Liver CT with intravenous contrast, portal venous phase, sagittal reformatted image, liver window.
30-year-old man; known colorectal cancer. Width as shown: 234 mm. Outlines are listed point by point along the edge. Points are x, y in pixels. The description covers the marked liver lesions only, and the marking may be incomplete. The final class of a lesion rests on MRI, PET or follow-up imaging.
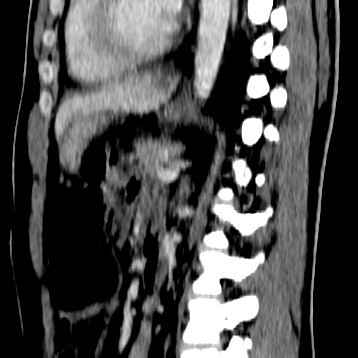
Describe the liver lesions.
This plane shows a round hypoattenuating lesion of about 14 x 13 mm in the liver.
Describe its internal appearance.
It has about 35 HU lower attenuation than the background liver (60 versus 95 HU).
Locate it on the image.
Outline: 153,70 163,70 164,73 168,73 168,75 171,76 169,88 153,88.
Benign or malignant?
It was classed as benign on MRI, PET or follow-up.